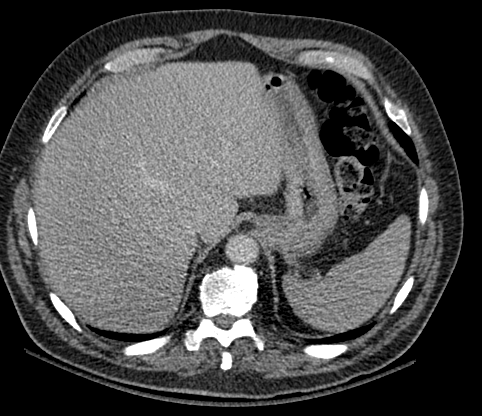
Portal venous liver CT, transverse slice, soft-tissue window.
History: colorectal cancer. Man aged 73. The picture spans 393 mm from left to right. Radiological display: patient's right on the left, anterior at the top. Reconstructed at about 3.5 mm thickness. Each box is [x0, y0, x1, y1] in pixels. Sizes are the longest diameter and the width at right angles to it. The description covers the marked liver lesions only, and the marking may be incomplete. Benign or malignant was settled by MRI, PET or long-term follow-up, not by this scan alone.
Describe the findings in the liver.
No liver lesion was outlined on this slice.